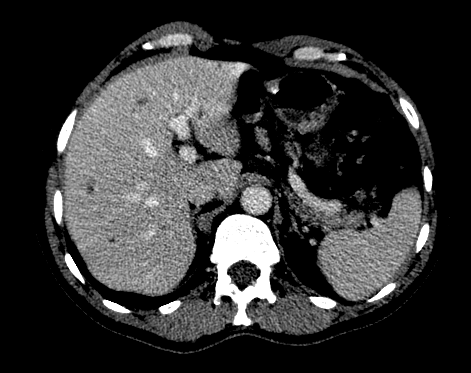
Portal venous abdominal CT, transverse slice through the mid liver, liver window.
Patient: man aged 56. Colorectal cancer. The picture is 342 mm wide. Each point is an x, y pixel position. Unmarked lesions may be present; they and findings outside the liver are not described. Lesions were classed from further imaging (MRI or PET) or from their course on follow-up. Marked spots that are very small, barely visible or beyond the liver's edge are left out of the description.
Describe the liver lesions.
This slice shows at least three marked liver lesions. (1) Hypoattenuating lesion, 0.8 x 0.4 cm, in the liver, at (138, 101). (2) 0.6 cm hypoattenuating focal lesion in the right lobe, with the slice passing through its inferior margin, at (90, 189). (3) 0.4 cm hypoattenuating focal lesion in the right hepatic lobe, posteriorly, at (112, 240). Lesion 3 is too small to characterize on this CT alone.
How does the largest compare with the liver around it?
Lesion 1 is too small to characterize.
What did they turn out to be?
All of them were classed as benign on MRI, PET or follow-up.